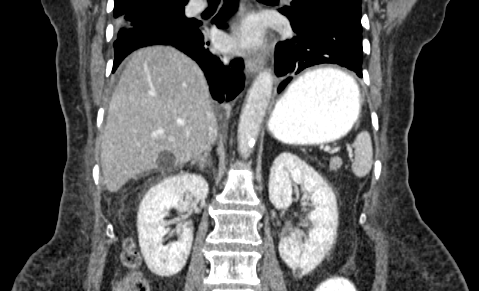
Liver CT, contrast-enhanced, coronal reformat, abdominal window (level 40, width 400 HU).
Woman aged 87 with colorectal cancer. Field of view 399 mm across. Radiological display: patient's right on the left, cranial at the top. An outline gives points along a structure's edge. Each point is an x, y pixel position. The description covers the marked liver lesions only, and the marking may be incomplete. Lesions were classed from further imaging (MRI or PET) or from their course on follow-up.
Findings: This plane shows a markedly hypoattenuating lesion of about 2.0 x 1.5 cm in the right hepatic lobe, inferiorly. Its attenuation is about 5 HU; the background liver is about 95 HU. Its margin is well defined. Its outline runs through (162, 150) (171, 150) (176, 154) (177, 162) (175, 163) (175, 166) (155, 165) (153, 160) (157, 158) (158, 151).
Summary: Markedly hypoattenuating lesion in the right hepatic lobe, up to 2.0 cm here.
Result of further work-up: It proved benign.